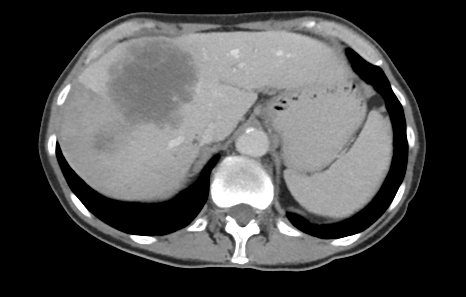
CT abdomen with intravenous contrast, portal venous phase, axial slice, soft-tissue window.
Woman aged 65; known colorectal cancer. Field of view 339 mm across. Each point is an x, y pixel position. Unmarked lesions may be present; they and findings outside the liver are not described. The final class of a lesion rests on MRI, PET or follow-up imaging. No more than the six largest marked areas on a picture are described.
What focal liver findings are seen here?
One marked liver lesion is cut in two separate parts on this slice. (1) Heterogeneous lesion, 66 by 60 mm, in the liver, at (162, 77). (2) 12 by 8 mm hypoattenuating lesion in the right liver lobe, about 50 HU, at (102, 141).
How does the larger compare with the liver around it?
Most of part 1 measures between 25 and 50 HU, relative to about 105 HU in the background liver.
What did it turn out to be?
The lesion proved malignant.